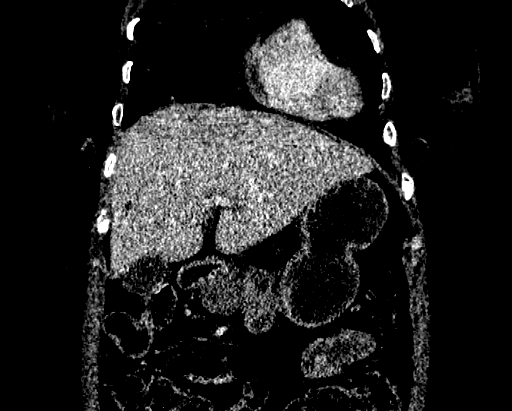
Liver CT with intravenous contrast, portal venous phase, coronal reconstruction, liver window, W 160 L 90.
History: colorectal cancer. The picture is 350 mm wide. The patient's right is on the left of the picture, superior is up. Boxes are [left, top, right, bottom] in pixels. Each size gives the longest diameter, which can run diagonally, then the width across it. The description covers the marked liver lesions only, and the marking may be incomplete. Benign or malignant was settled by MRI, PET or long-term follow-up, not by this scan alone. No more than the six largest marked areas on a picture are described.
- Findings: Two focal liver lesions are marked on this plane. (1) 8 by 6 mm hypoattenuating focal lesion in the right hepatic lobe, within [122, 202, 133, 210]. (2) 6 by 4 mm hypoattenuating focal lesion in the right hepatic lobe, inferiorly, within [109, 266, 115, 274].
- Appearance: They are too small to characterize.
- Impression: Two liver lesions in the right lobe, the larger 8 mm on this plane.
- Outcome: On further imaging or long-term follow-up, both proved benign.